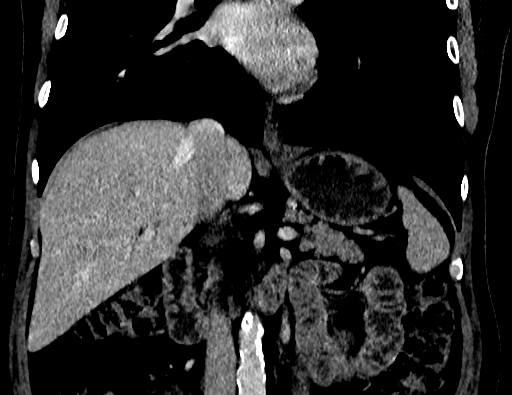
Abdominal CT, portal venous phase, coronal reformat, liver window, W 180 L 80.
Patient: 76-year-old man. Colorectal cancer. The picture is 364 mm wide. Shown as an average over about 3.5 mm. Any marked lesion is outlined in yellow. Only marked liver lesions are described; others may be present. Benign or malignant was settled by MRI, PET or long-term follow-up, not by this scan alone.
No liver lesion is outlined on this plane. The liver measures about 90 HU.